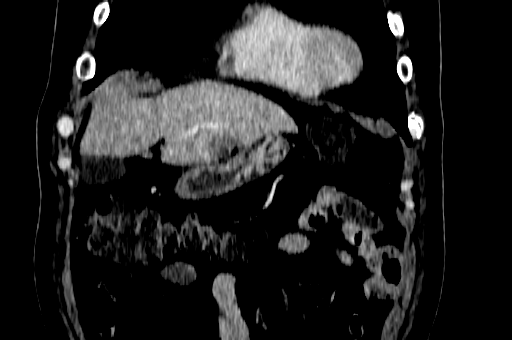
Liver CT with intravenous contrast, portal venous phase, coronal reconstruction, liver window.
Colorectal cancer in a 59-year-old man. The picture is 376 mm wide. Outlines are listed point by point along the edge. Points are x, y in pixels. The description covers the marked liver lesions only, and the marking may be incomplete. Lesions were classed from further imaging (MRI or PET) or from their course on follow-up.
FINDINGS: Hypoattenuating focal lesion in the left liver lobe, about 2.7 x 1.3 cm. It has about 30 HU lower attenuation than the background liver (50 versus 80 HU). Its edge follows 209,139 240,139 240,144 244,145 235,146 234,149 228,150 227,152 229,153 227,154 216,154 213,148 208,148 215,145 209,144.
Impression: Hypoattenuating focal lesion in the left liver lobe, 2.7 cm on this plane.
Result of further work-up: Malignant lesion.